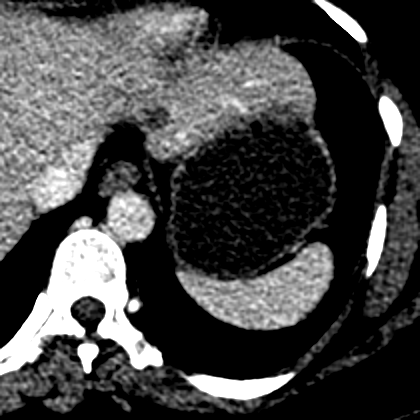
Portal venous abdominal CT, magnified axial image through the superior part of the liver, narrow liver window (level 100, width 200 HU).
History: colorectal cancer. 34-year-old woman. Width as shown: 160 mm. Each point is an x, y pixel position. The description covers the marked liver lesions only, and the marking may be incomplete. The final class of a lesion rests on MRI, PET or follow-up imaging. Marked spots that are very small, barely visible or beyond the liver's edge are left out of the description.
This slice shows a hypoattenuating lesion of about 0.9 cm in the liver. It is too small to characterize. Position: (157, 118). MRI, PET or follow-up imaging showed it to be benign.